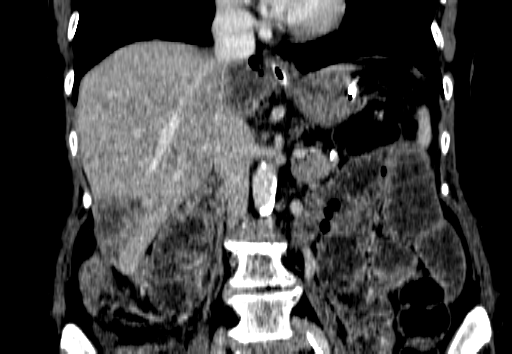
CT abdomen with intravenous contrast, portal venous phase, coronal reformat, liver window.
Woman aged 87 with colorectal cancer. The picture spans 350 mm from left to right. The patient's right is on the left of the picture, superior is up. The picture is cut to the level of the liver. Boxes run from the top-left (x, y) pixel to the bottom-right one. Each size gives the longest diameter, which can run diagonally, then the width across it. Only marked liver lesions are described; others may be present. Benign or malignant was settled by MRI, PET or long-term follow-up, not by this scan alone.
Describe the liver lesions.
Two focal liver lesions are marked on this plane. (1) 46 by 35 mm heterogeneous mass in the right lobe, subcapsular, within (95, 193) to (145, 256). (2) Hypoattenuating lesion, 38 by 31 mm, in the liver, subcapsular, within (225, 64) to (265, 113).
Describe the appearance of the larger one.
Most of lesion 1 measures between 35 and 75 HU, relative to about 95 HU in the background liver.
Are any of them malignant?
On further imaging or long-term follow-up, both proved malignant.